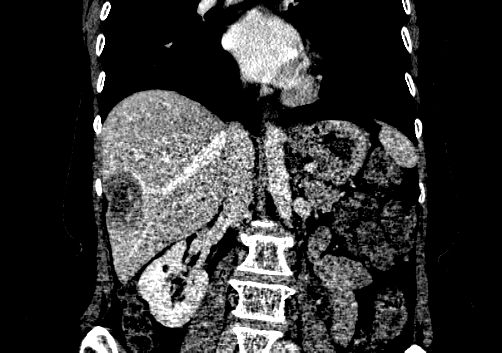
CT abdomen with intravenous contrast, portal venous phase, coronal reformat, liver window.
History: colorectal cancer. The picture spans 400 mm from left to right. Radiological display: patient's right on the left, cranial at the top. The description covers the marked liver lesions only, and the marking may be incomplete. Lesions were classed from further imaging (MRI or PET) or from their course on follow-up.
A heterogeneous lesion is seen in the right lobe; it measures about 49 x 36 mm on this plane. It measures mostly 35 to 85 HU, relative to about 110 HU in the background liver. MRI, PET or follow-up imaging showed it to be malignant.